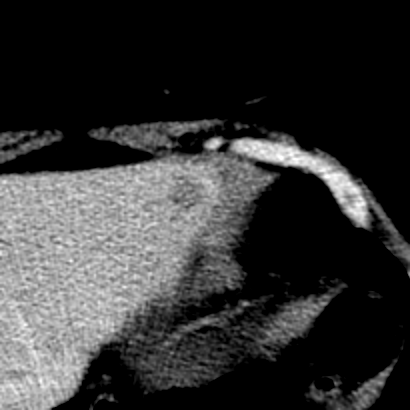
Liver CT with intravenous contrast, zoomed axial slice, narrow liver window (level 60, width 180 HU).
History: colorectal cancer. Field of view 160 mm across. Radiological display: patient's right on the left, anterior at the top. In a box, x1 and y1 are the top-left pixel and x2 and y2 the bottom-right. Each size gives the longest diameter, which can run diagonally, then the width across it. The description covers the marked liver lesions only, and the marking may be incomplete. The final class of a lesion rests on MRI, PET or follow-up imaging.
This slice shows a rounded mildly hypoattenuating lesion of about 16 by 15 mm in the left liver lobe. Its attenuation is about 60 HU; the adjacent liver is about 80 HU. Position: x1=170 y1=172 x2=209 y2=211. It proved to be malignant.